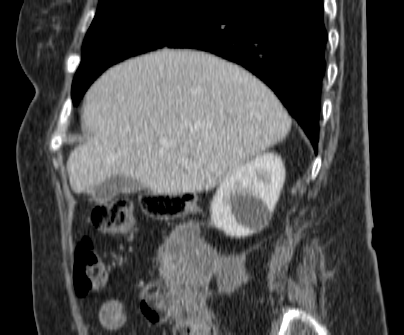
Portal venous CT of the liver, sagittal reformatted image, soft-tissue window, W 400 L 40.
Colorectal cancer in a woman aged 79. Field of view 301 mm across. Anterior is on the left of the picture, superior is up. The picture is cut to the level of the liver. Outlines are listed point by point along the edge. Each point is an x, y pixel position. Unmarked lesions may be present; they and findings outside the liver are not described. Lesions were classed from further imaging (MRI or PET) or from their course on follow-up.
Liver: No focal lesion was marked in the liver shown. The liver measures about 100 HU.